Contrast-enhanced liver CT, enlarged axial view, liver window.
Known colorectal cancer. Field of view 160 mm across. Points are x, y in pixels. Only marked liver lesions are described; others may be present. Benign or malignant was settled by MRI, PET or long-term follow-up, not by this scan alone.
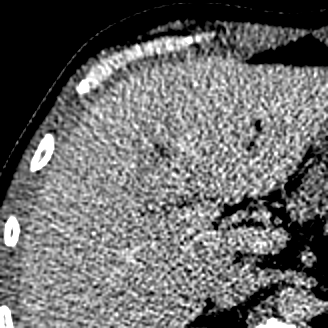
- Findings: There is a rounded hypoattenuating lesion in the liver, measuring about 12 by 10 mm.
- Appearance: Its attenuation is about 55 HU; the background liver is about 90 HU.
- Position: It lies at (163, 149).
- Impression: Rounded hypoattenuating lesion in the liver, up to 12 mm here.
- Outcome: Malignant lesion.